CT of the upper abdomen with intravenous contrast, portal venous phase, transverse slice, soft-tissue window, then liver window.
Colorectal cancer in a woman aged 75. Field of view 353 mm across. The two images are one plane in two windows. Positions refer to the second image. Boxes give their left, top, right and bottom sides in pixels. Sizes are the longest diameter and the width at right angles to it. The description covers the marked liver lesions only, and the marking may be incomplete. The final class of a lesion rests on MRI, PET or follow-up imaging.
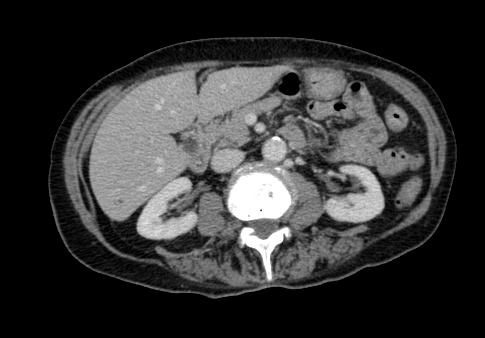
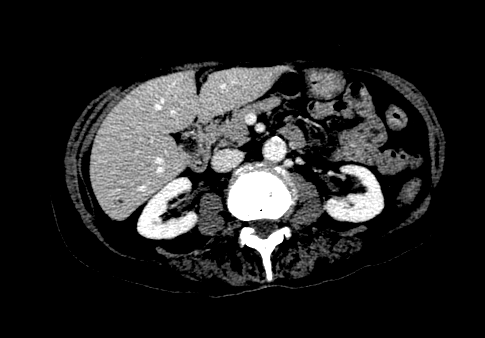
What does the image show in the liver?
This slice shows two marked liver lesions.
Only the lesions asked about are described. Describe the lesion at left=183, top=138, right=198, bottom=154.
Rounded markedly hypoattenuating focal lesion in the liver, about 12 x 11 mm. This slice passes through the inferior margin of the lesion. Its attenuation is about 15 HU; the adjacent liver is about 85 HU. It is well circumscribed. It proved benign.
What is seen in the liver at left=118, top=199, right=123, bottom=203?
Hypoattenuating lesion in the right liver lobe, posteriorly, about 5 mm. It is too small to characterize. MRI, PET or follow-up imaging showed it to be benign.